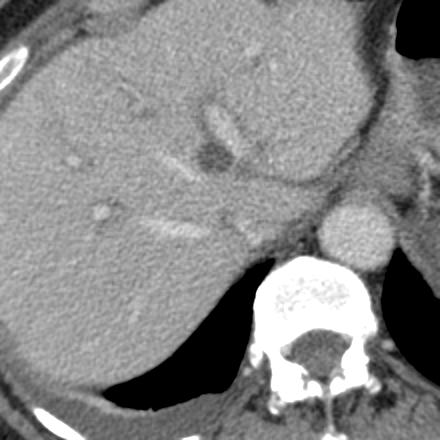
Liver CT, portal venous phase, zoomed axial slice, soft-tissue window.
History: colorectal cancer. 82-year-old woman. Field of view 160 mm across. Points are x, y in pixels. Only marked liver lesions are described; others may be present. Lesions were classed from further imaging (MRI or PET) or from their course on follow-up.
FINDINGS: Markedly hypoattenuating lesion in the liver, about 1.5 x 1.2 cm. Its attenuation is about 10 HU; the background liver is about 100 HU. Its margin is well defined. Location on the image: (213, 156).
IMPRESSION: Markedly hypoattenuating lesion of 1.5 cm in the liver.
Outcome: Benign lesion.